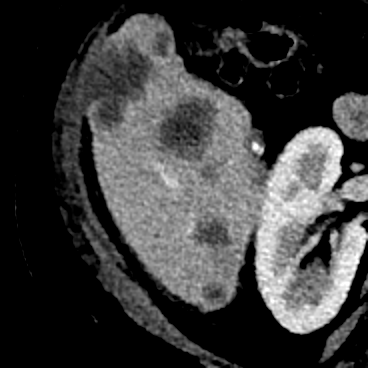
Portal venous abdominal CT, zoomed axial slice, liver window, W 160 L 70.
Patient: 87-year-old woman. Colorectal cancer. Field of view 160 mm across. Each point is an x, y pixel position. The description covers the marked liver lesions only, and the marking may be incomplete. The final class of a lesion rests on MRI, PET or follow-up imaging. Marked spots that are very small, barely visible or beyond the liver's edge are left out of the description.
- Findings: At least six marked liver lesions are seen on this slice. (1) 4.0 x 2.4 cm hypoattenuating lesion in the right hepatic lobe, at (122, 77). (2) Heterogeneous focal lesion, 2.9 x 2.7 cm, mostly 20 to 45 HU, in the right hepatic lobe, at (186, 132). (3) 1.8 x 1.4 cm heterogeneous focal lesion in the right hepatic lobe, mostly 30 to 55 HU, at (214, 235). (4) Ovoid mildly hypoattenuating lesion, 1.2 x 0.8 cm, in the right hepatic lobe, subcapsular, at (256, 141). (5) Hypoattenuating focal lesion, 1.0 x 0.7 cm, in the right hepatic lobe, at (213, 294). (6) Hypoattenuating focal lesion, 1.0 x 0.6 cm, in the right lobe, at (163, 45).
- Appearance: Lesion 1 measures about 30 HU relative to about 75 HU in the background liver.
- Impression: Multiple liver lesions in the right lobe, up to 4.0 cm here.
- Outcome: All of them proved malignant.